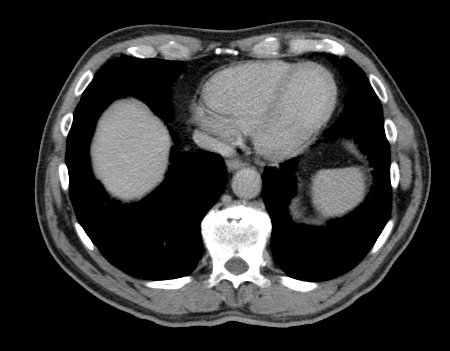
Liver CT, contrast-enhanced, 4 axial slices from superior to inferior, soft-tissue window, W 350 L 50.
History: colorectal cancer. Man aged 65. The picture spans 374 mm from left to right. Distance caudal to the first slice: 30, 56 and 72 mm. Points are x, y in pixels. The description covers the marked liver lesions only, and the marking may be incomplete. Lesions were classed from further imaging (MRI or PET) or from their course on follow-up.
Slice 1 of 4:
No liver lesion was outlined on this slice.
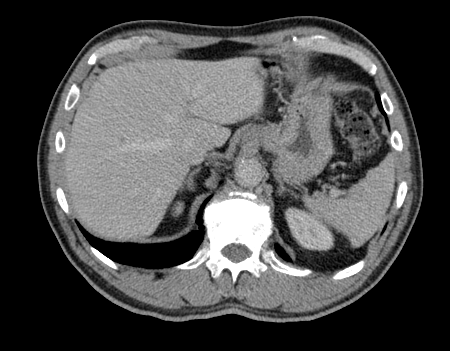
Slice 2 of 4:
There is a hypoattenuating focal lesion in the right hepatic lobe, measuring about 6 mm. It is too small to characterize on this CT alone. It lies at (122, 139).
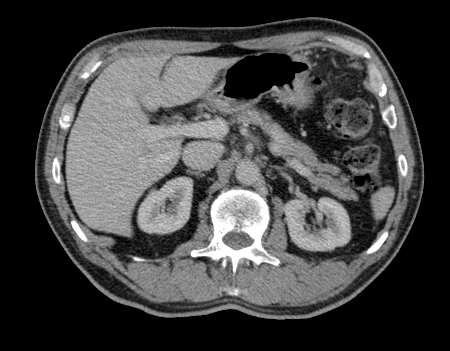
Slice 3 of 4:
No liver lesion is outlined on this slice.
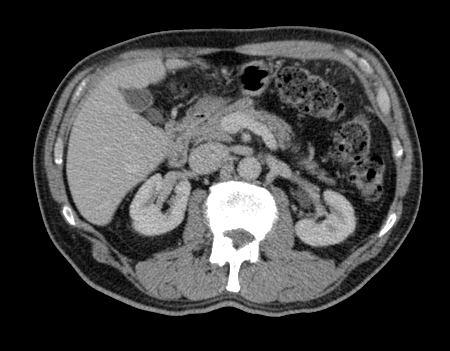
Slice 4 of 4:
No liver lesion was outlined on this slice.
Impression: One liver lesion is marked in the scan in the right lobe.
Outcome: On further imaging or long-term follow-up, it proved benign.